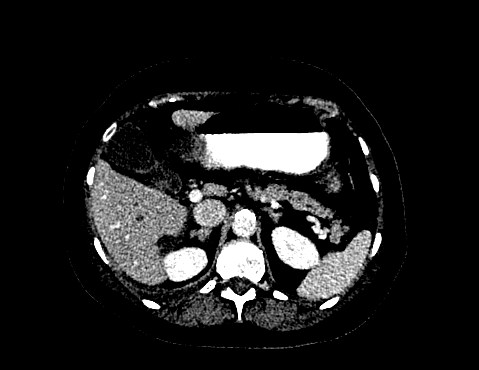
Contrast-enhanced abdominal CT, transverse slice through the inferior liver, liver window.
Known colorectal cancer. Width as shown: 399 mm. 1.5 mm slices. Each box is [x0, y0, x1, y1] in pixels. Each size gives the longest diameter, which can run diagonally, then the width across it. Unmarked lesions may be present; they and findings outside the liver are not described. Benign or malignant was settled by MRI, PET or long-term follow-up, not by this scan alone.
Liver: This slice shows two marked liver lesions. (1) Hypoattenuating focal lesion, 20 x 17 mm, in the right hepatic lobe, inferiorly, posteriorly, within [157, 234, 177, 256]. (2) Hypoattenuating lesion, 9 mm, in the right liver lobe, in its inferior part, within [135, 213, 144, 222]. Lesion 1 has about 80 HU lower attenuation than the background liver (15 versus 95 HU). It is well defined.
Summary: Two liver lesions in the right lobe, the larger 20 mm on this slice.
Result of further work-up: Both proved benign.